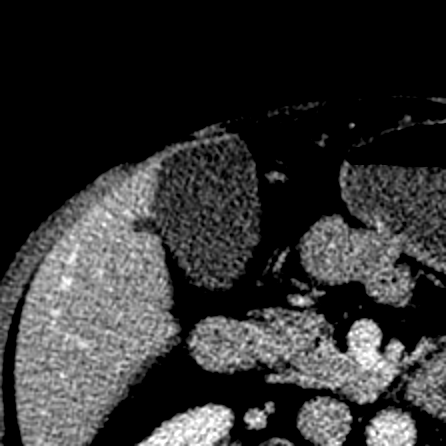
Portal venous abdominal CT, enlarged axial view, liver window, W 160 L 70.
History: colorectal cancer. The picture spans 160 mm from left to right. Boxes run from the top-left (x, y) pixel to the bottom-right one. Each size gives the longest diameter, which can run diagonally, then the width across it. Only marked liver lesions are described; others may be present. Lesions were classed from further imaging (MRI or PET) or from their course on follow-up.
This slice shows a hypoattenuating lesion of about 0.9 x 0.5 cm in the liver. It is too small to characterize on this CT alone. Its bounding box is (134, 218) to (157, 231). It was classed as benign on MRI, PET or follow-up.